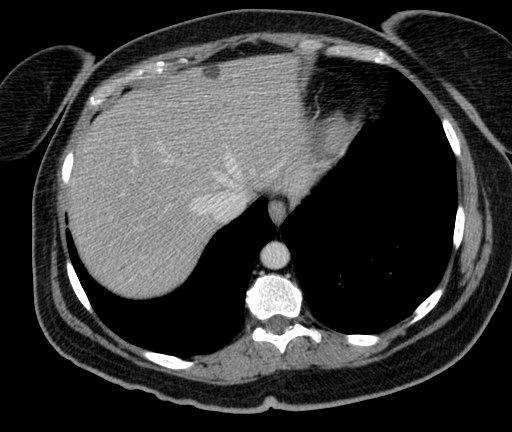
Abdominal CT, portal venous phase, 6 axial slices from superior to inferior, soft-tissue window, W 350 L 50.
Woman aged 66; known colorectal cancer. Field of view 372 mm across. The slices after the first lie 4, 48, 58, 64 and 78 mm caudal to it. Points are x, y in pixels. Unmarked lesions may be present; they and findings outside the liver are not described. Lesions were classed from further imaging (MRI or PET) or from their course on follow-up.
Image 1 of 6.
This slice shows a markedly hypoattenuating lesion of about 1.4 x 1.1 cm in the left hepatic lobe, subcapsular. It measures about -5 HU relative to about 80 HU in the background liver. It is well circumscribed. Location on the image: (211, 71).
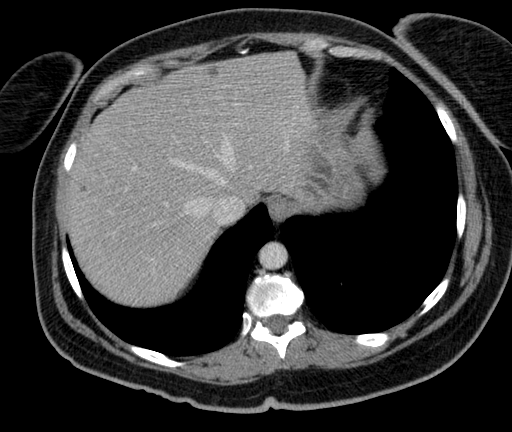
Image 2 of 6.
Two marked liver lesions are seen on this slice. (1) Hypoattenuating lesion, 1.6 x 0.8 cm, in the left hepatic lobe, at (212, 70). (2) Hypoattenuating lesion, 0.9 x 0.6 cm, in the right lobe, at (83, 188). Lesion 2 is too small to characterize on this CT alone. Lesion 1's attenuation is about 30 HU; the background liver is about 80 HU.
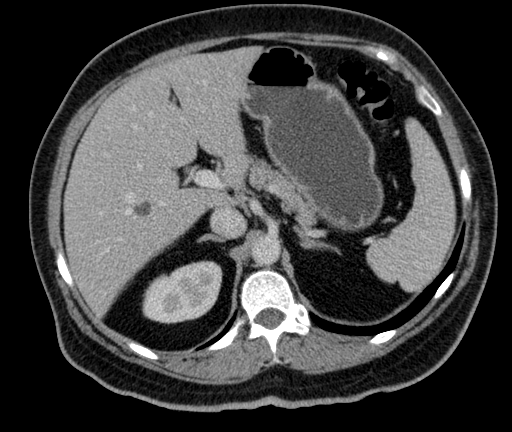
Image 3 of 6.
This slice shows a markedly hypoattenuating lesion of about 1.5 x 1.1 cm in the right hepatic lobe. It has about 75 HU lower attenuation than the background liver (15 versus 90 HU). It is well defined. Position: (143, 209).
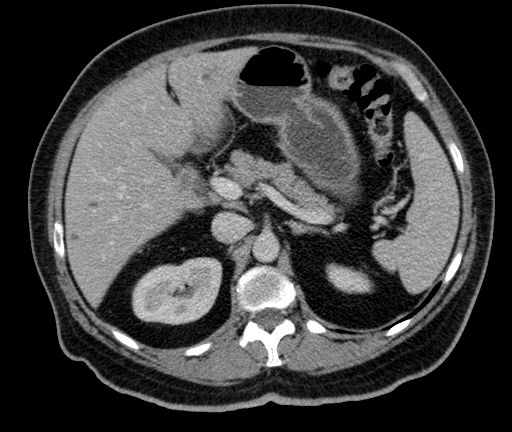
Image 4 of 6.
This slice shows three marked liver lesions. (1) Hypoattenuating lesion, 0.9 x 0.6 cm, in the right lobe, at (92, 203). (2) Hypoattenuating lesion, 0.7 x 0.5 cm, in the right hepatic lobe, at (73, 237). (3) 0.5 x 0.3 cm hypoattenuating focal lesion in the left hepatic lobe, with the slice passing through its superior margin, at (203, 76). Lesion 2 is too small to characterize. Lesion 1 is too small to characterize on this CT alone.
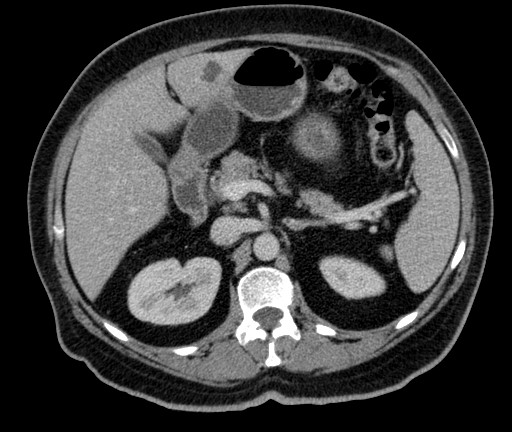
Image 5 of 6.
Oval markedly hypoattenuating focal lesion in the left lobe, about 1.8 x 1.3 cm. It has about 70 HU lower attenuation than the background liver (10 versus 80 HU). It is well circumscribed.
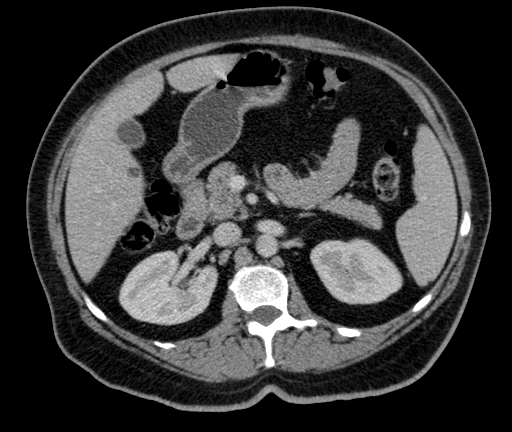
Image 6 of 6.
There is a hypoattenuating focal lesion in the right liver lobe, subcapsular, measuring about 0.9 cm. It is too small to characterize on this CT alone. Location on the image: (133, 171).
Impression: These slices show seven marked liver lesions in both lobes. Over all slices, the largest is 1.7 x 1.8 x 1.6 cm in extent (transverse x anteroposterior x craniocaudal), about 2 mL.
Outcome: All of them were benign.